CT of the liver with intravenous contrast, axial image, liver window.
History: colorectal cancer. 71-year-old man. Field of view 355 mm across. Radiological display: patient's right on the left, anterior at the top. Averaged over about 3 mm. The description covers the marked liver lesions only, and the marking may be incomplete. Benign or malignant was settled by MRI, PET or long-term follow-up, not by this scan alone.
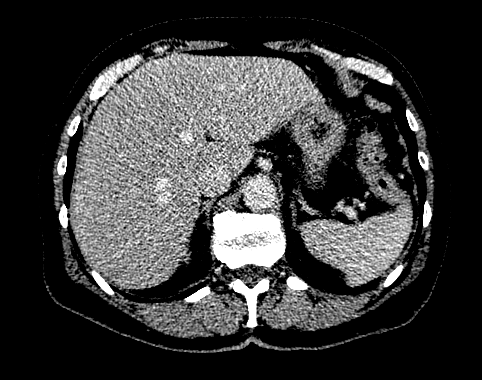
No liver lesion is outlined on this slice.